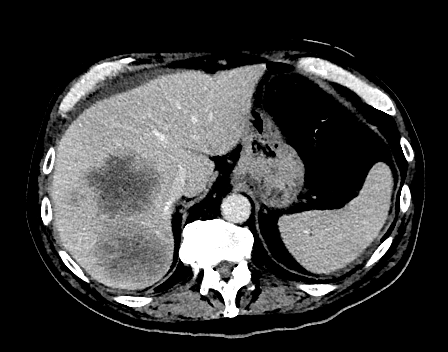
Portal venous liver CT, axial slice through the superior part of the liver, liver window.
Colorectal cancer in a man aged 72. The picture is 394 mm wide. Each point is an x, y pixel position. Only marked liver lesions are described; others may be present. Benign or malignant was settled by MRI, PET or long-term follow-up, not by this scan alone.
This slice shows three marked areas that are joined on neighboring slices. (1) 67 by 62 mm round heterogeneous lesion in the right hepatic lobe, at (125, 185). (2) Ovoid hypoattenuating lesion, 68 by 51 mm, about 45 HU, in the right hepatic lobe, at (129, 253). (3) 19 by 14 mm oval mildly hypoattenuating lesion in the right liver lobe, about 60 HU, at (74, 199). Part 1's attenuation varies from about 25 to 50 HU, relative to about 75 HU in the background liver. MRI, PET or follow-up imaging showed the lesion to be malignant.